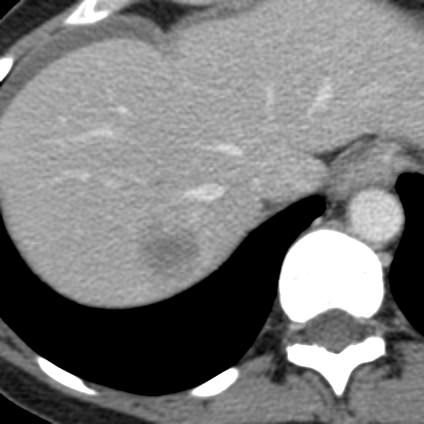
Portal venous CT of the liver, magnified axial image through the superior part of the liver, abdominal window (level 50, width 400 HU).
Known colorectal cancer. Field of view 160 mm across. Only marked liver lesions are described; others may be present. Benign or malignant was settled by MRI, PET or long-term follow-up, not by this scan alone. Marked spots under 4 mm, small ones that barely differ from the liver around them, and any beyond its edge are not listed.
Hypoattenuating focal lesion in the right lobe, about 2.4 x 2.0 cm. Its attenuation is about 55 HU; the background liver is about 100 HU. It was classed as malignant on MRI, PET or follow-up.